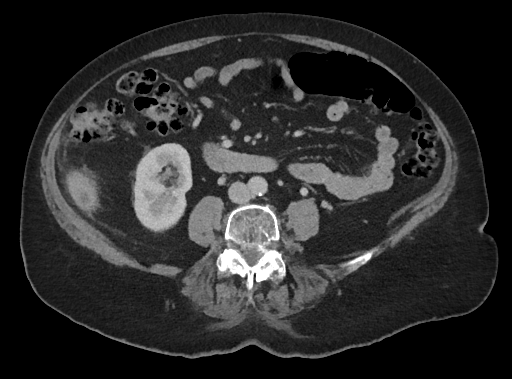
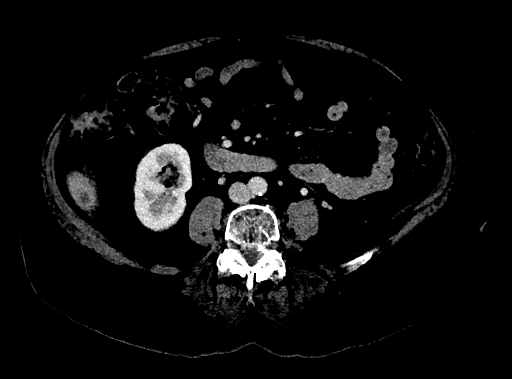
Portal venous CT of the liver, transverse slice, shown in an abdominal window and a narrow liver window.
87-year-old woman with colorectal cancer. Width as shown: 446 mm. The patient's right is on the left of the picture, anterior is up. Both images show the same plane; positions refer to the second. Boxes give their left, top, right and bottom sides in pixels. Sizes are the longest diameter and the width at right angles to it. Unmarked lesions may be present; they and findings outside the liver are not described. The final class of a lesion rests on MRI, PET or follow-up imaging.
FINDINGS: A lesion is seen in the right liver lobe; it measures about 1.3 x 1.2 cm on this slice. Location on the image: left=77, top=192, right=91, bottom=205.
IMPRESSION: Lesion of 1.3 cm in the right liver lobe.
Result of further work-up: Malignant lesion.